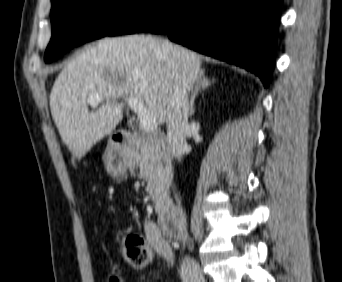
CT abdomen with intravenous contrast, portal venous phase, sagittal reconstruction, soft-tissue window.
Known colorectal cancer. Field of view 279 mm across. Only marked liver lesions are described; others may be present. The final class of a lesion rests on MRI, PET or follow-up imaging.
Findings: A hypoattenuating lesion is seen in the liver; it measures about 22 x 13 mm on this plane. It measures about 60 HU relative to about 105 HU in the background liver.
Summary: Hypoattenuating lesion of 22 mm in the liver.
Outcome: On further imaging or long-term follow-up, it proved benign.